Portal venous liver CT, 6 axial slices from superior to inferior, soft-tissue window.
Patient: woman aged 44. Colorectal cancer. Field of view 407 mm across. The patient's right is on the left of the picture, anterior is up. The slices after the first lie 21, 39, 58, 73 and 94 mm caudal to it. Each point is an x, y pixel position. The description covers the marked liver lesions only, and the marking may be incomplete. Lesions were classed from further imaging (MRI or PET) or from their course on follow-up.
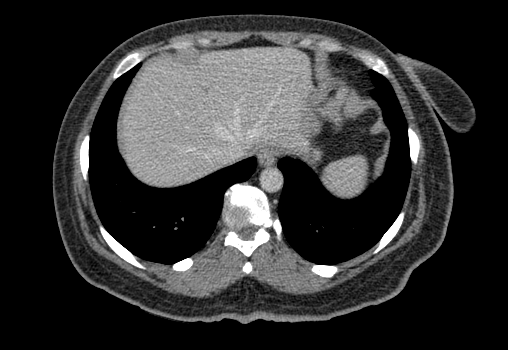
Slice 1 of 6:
No focal lesion was marked in the liver shown.
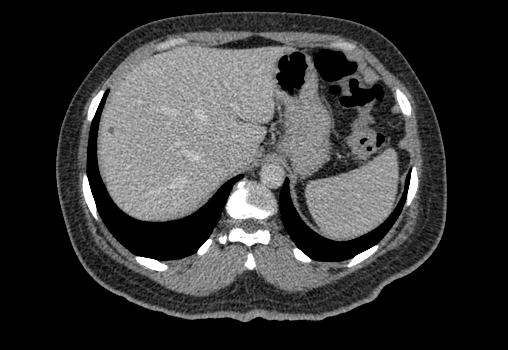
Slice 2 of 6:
This slice shows a hypoattenuating focal lesion of about 0.7 cm in the right hepatic lobe. It is too small to characterize. Position: (111, 130).
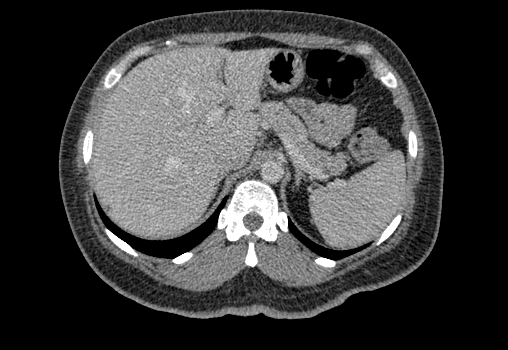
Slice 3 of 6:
There is a hypoattenuating lesion in the right hepatic lobe, subcapsular, measuring about 0.7 x 0.5 cm. It is too small to characterize on this CT alone. Position: (108, 206).
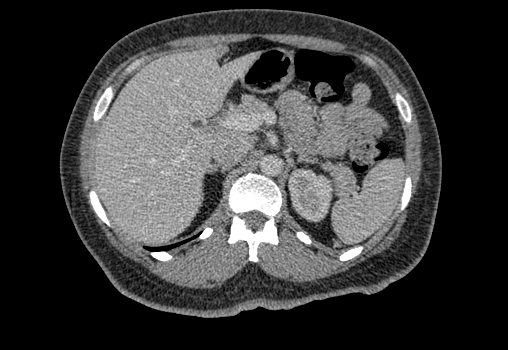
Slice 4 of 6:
No focal liver lesion is marked on this slice.
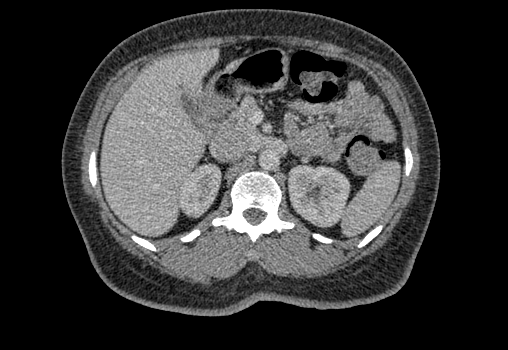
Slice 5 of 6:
No liver lesion was outlined on this slice.
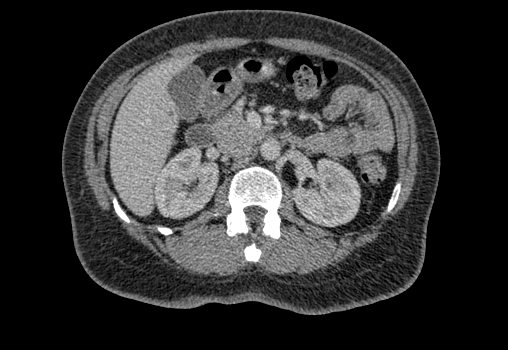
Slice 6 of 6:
Hypoattenuating lesion in the right hepatic lobe, about 0.7 x 0.5 cm. It is too small to characterize. It lies at (170, 112).
IMPRESSION: Three liver lesions are marked in the scan in the right lobe.
Outcome: MRI, PET or follow-up imaging showed all of them to be benign.